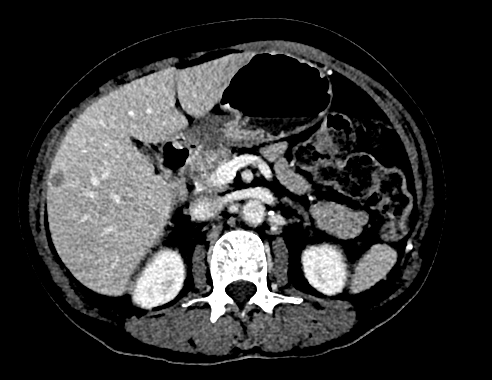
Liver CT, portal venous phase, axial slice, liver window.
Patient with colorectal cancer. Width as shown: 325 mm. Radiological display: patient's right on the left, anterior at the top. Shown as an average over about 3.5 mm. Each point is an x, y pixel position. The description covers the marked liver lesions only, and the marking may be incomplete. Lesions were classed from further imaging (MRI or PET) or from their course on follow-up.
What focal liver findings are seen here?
A hypoattenuating lesion is seen in the right lobe; it measures about 1.4 x 0.9 cm on this slice.
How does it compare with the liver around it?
It measures about 75 HU relative to about 105 HU in the background liver.
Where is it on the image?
Position: (59, 176).
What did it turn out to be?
It was classed as malignant on MRI, PET or follow-up.